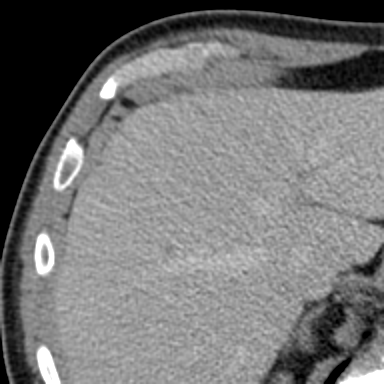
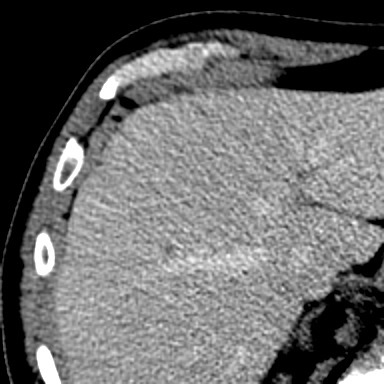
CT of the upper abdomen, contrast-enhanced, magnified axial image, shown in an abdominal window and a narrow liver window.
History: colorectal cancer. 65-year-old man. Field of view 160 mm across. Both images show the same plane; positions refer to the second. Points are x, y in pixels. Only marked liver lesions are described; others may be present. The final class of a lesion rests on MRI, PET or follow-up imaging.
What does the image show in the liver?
Hypoattenuating focal lesion in the right lobe, about 6 mm.
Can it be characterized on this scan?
It is under 1 cm, too small to characterize on CT.
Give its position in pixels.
Position: (169, 248).
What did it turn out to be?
MRI, PET or follow-up imaging showed it to be benign.